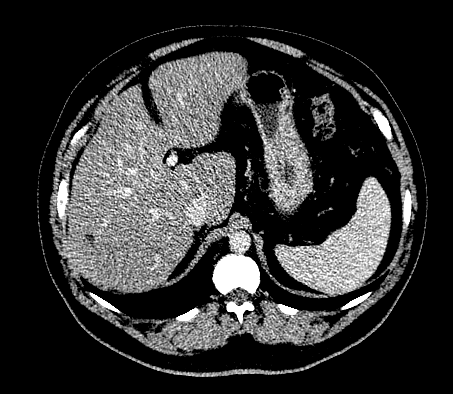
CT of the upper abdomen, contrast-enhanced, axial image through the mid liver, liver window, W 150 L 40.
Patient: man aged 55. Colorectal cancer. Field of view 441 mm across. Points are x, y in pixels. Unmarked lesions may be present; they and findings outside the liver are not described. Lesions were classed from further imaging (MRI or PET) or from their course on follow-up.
Description: There is a markedly hypoattenuating lesion in the right liver lobe, posteriorly, measuring about 12 x 8 mm. Its attenuation is about 0 HU; the background liver is about 50 HU. It lies at (90, 239).
Conclusion: Markedly hypoattenuating lesion in the right liver lobe, up to 12 mm here.
Outcome: Benign.